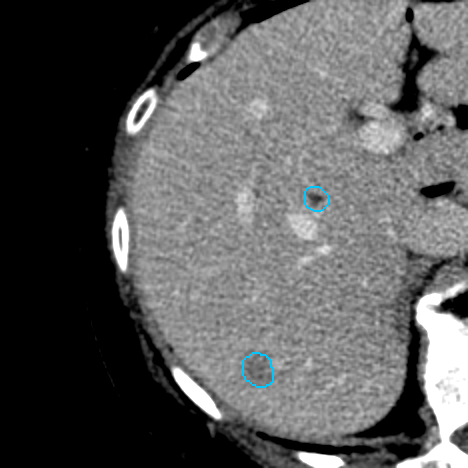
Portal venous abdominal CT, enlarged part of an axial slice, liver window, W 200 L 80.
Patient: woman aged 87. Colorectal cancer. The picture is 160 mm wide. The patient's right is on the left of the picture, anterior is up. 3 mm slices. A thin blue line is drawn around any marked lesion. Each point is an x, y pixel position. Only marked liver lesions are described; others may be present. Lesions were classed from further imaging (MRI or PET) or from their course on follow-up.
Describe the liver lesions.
Two focal liver lesions are marked on this slice.
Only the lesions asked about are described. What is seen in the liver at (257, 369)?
Hypoattenuating lesion in the right liver lobe, about 1.2 x 1.0 cm. It has about 30 HU lower attenuation than the background liver (65 versus 95 HU). It proved malignant.
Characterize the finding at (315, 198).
Hypoattenuating lesion in the right liver lobe, about 0.5 cm. It is too small to characterize. MRI, PET or follow-up imaging showed it to be benign.